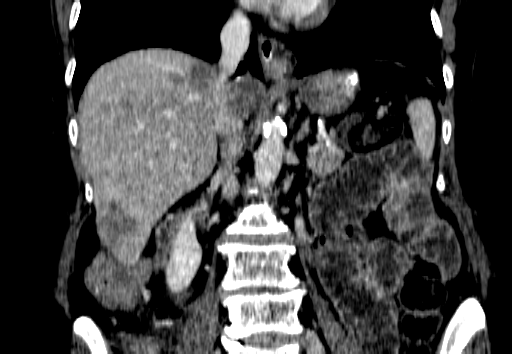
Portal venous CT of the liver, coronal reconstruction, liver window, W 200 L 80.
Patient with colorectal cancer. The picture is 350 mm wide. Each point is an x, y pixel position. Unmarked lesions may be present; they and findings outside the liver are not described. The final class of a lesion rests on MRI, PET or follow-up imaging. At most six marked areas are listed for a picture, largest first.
Four focal liver lesions are marked on this plane. (1) 31 by 27 mm hypoattenuating mass lesion in the right hepatic lobe, with the plane passing through its posterior margin, at (117, 224). (2) 28 by 18 mm oval hypoattenuating focal lesion in the liver, subcapsular, about 50 HU, at (240, 91). (3) 21 by 16 mm ovoid hypoattenuating lesion in the liver, subcapsular, about 55 HU, at (199, 74). (4) Hypoattenuating lesion, 11 by 8 mm, about 75 HU, in the right hepatic lobe, at (177, 77). Lesion 1 measures about 60 HU relative to about 95 HU in the background liver. All of them were classed as malignant.